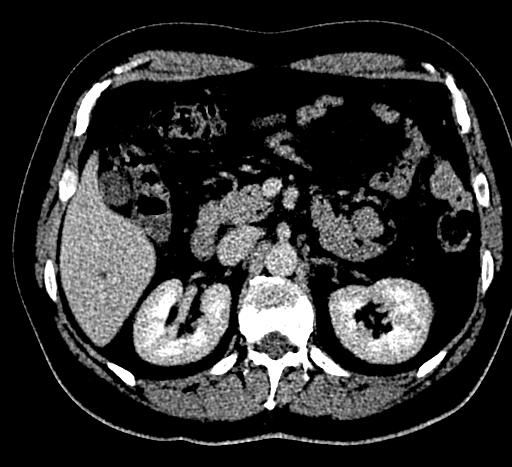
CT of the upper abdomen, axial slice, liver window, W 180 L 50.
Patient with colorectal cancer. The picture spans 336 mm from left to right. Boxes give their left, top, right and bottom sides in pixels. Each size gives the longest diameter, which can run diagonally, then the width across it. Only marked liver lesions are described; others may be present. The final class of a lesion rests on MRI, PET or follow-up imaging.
FINDINGS: Hypoattenuating focal lesion in the right hepatic lobe, about 0.7 x 0.5 cm. It is too small to characterize. It lies within left=100, top=271, right=107, bottom=280.
Conclusion: Hypoattenuating focal lesion in the right hepatic lobe, up to 0.7 cm here.
Outcome: It was classed as malignant on MRI, PET or follow-up.